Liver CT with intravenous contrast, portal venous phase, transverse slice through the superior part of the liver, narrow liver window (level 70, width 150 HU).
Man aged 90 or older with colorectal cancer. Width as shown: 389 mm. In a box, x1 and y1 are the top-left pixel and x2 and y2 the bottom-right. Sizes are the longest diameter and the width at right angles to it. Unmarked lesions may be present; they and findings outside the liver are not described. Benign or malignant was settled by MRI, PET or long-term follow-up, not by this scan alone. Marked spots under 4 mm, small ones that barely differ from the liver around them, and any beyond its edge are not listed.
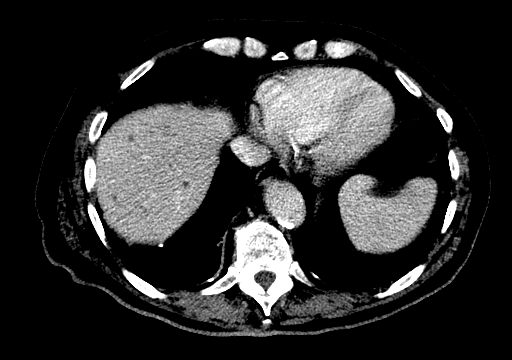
This slice shows at least two marked liver lesions. (1) 8 by 6 mm hypoattenuating focal lesion in the right liver lobe, near the dome, within x1=183 y1=179 x2=190 y2=188. (2) Hypoattenuating focal lesion, 6 mm, in the right hepatic lobe, near the hepatic dome, within x1=112 y1=195 x2=117 y2=202. They are too small to characterize on this CT alone. MRI, PET or follow-up imaging showed both to be benign.